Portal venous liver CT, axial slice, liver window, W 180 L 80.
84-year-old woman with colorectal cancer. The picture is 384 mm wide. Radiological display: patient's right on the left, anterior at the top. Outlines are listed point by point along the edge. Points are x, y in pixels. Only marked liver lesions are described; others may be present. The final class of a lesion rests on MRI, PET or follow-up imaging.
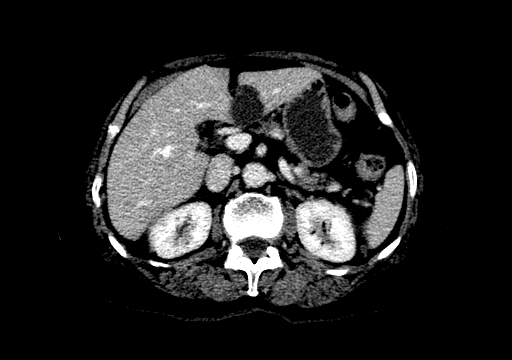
Findings: Markedly hypoattenuating focal lesion mostly in the left hepatic lobe, about 31 x 27 mm. It has about 90 HU lower attenuation than the background liver (10 versus 100 HU). Its margin is well defined. Its outline runs through 243,86 250,86 258,91 259,98 263,105 263,111 259,118 247,122 246,124 237,124 232,120 228,113 230,109 230,101 236,95 238,89.
Conclusion: Markedly hypoattenuating focal lesion mostly in the left hepatic lobe, 31 mm on this slice.
Final class: Benign lesion.